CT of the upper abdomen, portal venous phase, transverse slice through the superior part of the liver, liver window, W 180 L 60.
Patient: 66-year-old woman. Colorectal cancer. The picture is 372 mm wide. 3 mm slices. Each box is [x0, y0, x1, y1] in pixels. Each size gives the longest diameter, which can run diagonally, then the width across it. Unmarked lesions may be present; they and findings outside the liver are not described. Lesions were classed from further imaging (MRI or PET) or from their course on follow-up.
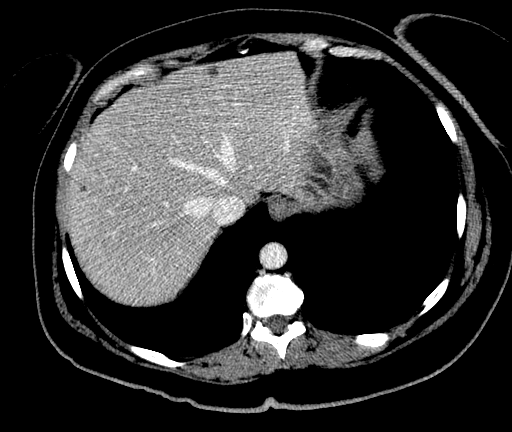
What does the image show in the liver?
Two focal liver lesions are marked on this slice.
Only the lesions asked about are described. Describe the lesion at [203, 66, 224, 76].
Hypoattenuating focal lesion in the left hepatic lobe, about 16 x 8 mm. Its attenuation is about 30 HU; the background liver is about 80 HU. It was classed as benign.
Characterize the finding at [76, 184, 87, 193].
Hypoattenuating focal lesion in the right hepatic lobe, about 9 x 6 mm. It is too small to characterize on this CT alone. On further imaging or long-term follow-up, it proved benign.